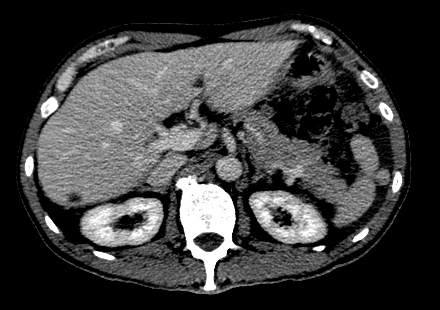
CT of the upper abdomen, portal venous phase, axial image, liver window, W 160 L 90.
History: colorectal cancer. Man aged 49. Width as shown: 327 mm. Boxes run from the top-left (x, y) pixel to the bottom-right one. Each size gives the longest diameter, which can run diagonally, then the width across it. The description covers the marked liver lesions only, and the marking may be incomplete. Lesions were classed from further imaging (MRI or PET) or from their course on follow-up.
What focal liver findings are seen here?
There is a hypoattenuating lesion in the right liver lobe, measuring about 11 by 9 mm.
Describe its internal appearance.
It measures about 40 HU relative to about 95 HU in the background liver.
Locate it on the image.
Position: (67, 191) to (82, 202).
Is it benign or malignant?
Malignant.